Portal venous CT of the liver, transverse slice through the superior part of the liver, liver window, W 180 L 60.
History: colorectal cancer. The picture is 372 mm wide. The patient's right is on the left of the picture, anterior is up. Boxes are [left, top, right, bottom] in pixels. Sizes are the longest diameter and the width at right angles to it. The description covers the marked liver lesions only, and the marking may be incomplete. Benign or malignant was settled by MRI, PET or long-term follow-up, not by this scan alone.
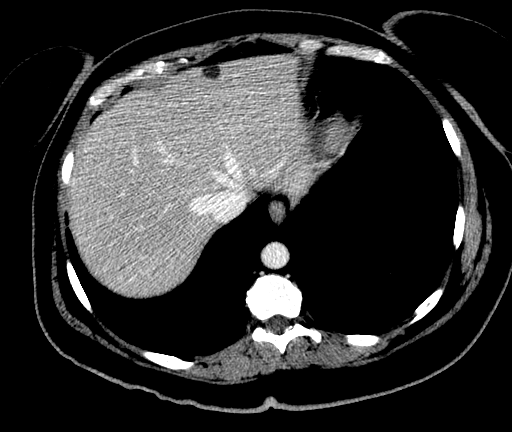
A markedly hypoattenuating focal lesion is seen in the left hepatic lobe, subcapsular; it measures about 14 x 11 mm on this slice. It has about 85 HU lower attenuation than the background liver (-5 versus 80 HU). It is well defined. Its bounding box is [203, 64, 221, 78]. On further imaging or long-term follow-up, it proved benign.